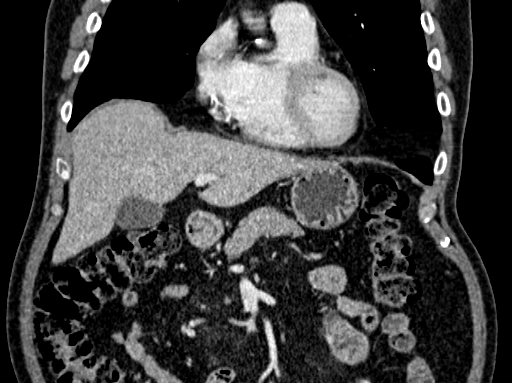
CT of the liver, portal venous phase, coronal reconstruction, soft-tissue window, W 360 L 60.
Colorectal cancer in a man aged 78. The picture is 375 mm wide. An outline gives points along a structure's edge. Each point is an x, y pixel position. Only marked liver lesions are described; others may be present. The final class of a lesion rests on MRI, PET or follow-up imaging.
Findings: No liver lesion was outlined on this plane. Liver attenuation is about 105 HU.